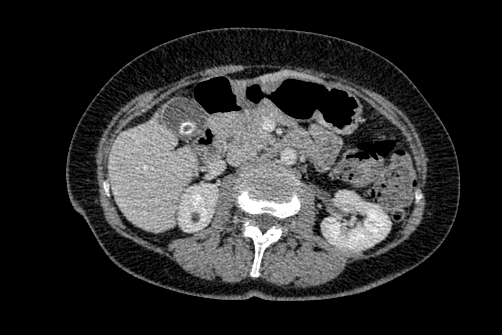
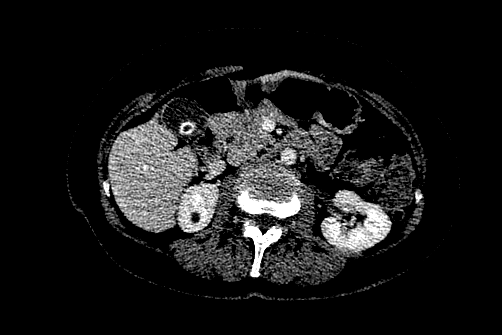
Portal venous CT of the liver, axial image through the inferior part of the liver, shown in an abdominal window and a narrow liver window.
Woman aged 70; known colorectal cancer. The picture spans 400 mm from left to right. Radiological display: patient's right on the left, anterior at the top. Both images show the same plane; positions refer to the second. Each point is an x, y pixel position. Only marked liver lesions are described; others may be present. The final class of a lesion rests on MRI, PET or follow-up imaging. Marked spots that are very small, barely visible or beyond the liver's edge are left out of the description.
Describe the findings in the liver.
Oval mildly hypoattenuating lesion in the right hepatic lobe, in its inferior part, about 14 x 9 mm. This is a slice through the inferior margin of the lesion.
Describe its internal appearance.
It has about 10 HU lower attenuation than the background liver (95 versus 105 HU).
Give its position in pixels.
It lies at (122, 167).
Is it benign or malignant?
It was classed as malignant on MRI, PET or follow-up.